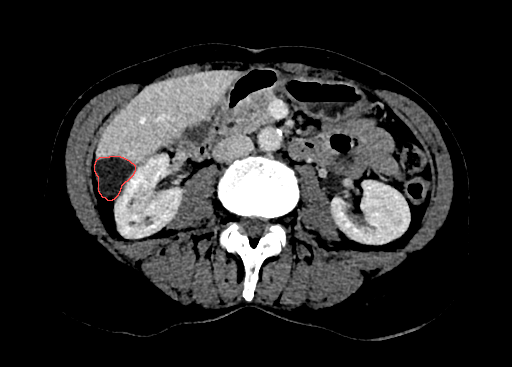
CT of the liver with intravenous contrast, portal venous phase, axial slice through the inferior liver, liver window, W 200 L 80.
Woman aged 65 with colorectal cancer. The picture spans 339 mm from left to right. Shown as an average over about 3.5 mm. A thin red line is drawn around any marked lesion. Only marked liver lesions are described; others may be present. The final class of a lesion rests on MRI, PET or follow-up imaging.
- Findings: Markedly hypoattenuating lesion in the right hepatic lobe, in its inferior part, subcapsular, about 2.9 x 2.6 cm.
- Appearance: It has about 105 HU lower attenuation than the background liver (10 versus 115 HU). It is well circumscribed.
- Impression: Markedly hypoattenuating lesion in the right hepatic lobe, 2.9 cm on this slice.
- Outcome: Benign lesion.